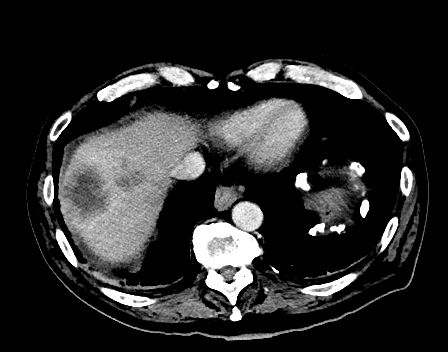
Abdominal CT, portal venous phase, transverse slice through the superior part of the liver, narrow liver window (level 50, width 150 HU).
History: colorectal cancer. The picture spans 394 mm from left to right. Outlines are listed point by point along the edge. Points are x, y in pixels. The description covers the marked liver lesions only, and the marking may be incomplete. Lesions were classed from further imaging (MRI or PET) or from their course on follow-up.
Liver: One marked liver lesion is cut in two separate parts on this slice. (1) Rounded heterogeneous lesion, 48 by 41 mm, in the right lobe, near the dome, with the slice passing through its superior margin, outline (84, 165) (91, 165) (102, 174) (106, 179) (106, 182) (103, 188) (108, 189) (110, 192) (110, 203) (108, 206) (108, 209) (91, 218) (78, 215) (73, 210) (73, 206) (65, 198) (64, 195) (64, 187) (68, 179) (77, 168) (82, 167). (2) Mildly hypoattenuating focal lesion, 29 by 27 mm, in the right hepatic lobe, near the hepatic dome, with the slice passing through its superior margin, outline (124, 160) (126, 160) (129, 168) (132, 171) (135, 169) (139, 169) (142, 171) (145, 178) (145, 180) (141, 184) (128, 190) (121, 190) (116, 187) (114, 184) (114, 178) (119, 171) (121, 162). Most of part 1 measures between 25 and 50 HU, relative to about 75 HU in the background liver. Its center has lower attenuation than its periphery.
Final classification: Malignant lesion.